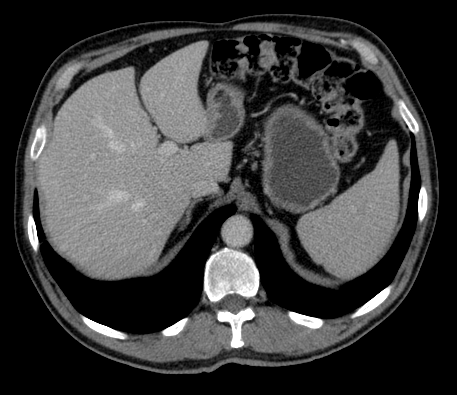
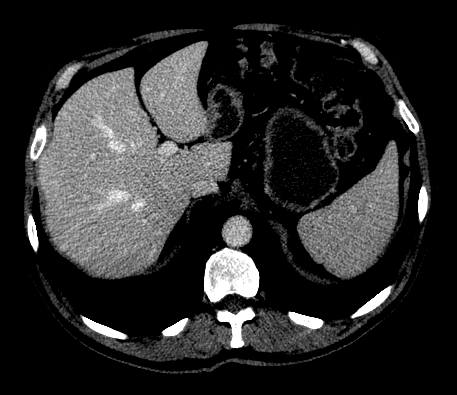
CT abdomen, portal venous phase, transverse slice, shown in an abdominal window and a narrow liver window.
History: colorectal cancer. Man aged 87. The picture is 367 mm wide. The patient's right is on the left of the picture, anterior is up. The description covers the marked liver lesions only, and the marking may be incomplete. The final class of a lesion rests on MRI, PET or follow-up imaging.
Findings: No liver lesion was outlined on this slice. The liver measures about 90 HU.